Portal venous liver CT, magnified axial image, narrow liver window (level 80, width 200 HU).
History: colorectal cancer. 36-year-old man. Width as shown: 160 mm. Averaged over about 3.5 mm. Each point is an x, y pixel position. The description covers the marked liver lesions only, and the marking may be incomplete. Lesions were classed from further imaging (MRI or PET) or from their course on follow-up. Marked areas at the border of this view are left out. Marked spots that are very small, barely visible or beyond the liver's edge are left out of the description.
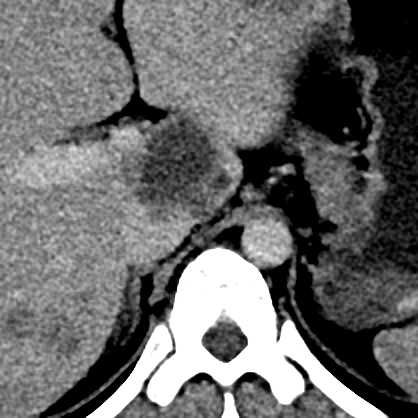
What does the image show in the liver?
This slice shows at least four marked areas in the liver.
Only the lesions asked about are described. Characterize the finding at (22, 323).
Round hypoattenuating focal lesion in the right hepatic lobe, posteriorly, about 12 by 12 mm. It measures about 65 HU relative to about 85 HU in the background liver. It proved malignant.
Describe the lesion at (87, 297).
Hypoattenuating focal lesion in the right liver lobe, posteriorly, about 10 by 7 mm. This is a slice through the inferior margin of the lesion. Its attenuation is about 55 HU; the background liver is about 85 HU. It was classed as malignant.
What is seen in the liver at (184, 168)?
Heterogeneous mass lesion in the liver, about 38 by 34 mm. It measures mostly 25 to 50 HU, relative to about 90 HU in the background liver. It proved to be malignant.